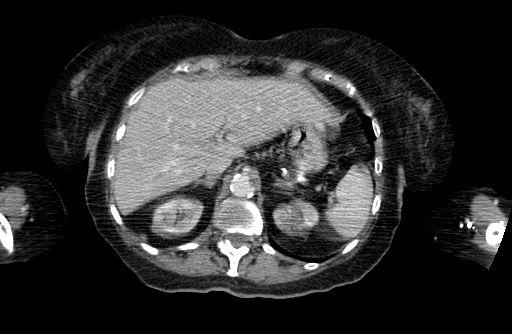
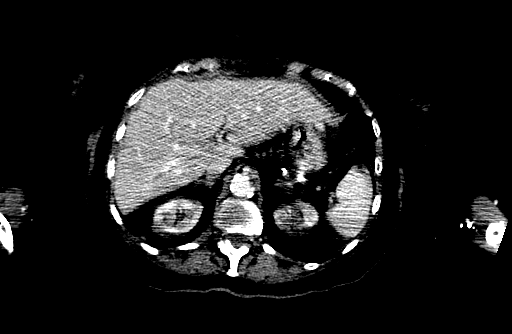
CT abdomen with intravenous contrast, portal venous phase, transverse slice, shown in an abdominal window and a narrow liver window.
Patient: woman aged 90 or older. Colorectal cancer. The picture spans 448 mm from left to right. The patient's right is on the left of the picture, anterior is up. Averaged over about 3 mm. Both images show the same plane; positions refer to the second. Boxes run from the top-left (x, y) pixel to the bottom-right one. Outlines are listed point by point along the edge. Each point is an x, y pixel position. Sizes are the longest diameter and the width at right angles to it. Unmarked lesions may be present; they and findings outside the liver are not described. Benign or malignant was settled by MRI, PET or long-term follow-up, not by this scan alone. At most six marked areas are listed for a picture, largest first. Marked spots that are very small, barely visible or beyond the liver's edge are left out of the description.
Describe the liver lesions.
No liver lesion is outlined on this slice.